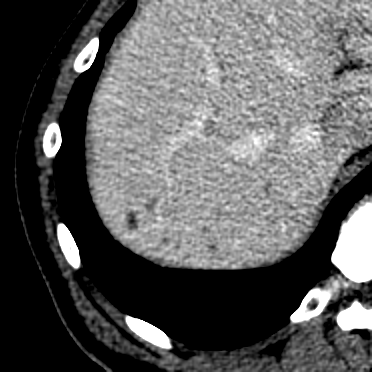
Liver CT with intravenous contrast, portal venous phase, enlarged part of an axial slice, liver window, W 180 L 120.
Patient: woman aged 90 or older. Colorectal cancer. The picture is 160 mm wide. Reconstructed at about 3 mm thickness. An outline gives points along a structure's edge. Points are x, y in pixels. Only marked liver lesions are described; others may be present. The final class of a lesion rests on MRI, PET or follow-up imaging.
Liver: A hypoattenuating lesion is seen in the right liver lobe; it measures about 8 mm on this slice. It is too small to characterize. Its edge follows 128,212 135,212 139,218 135,229 126,229 124,225 124,218.
IMPRESSION: Hypoattenuating lesion of 8 mm in the right liver lobe.
Outcome: On further imaging or long-term follow-up, it proved benign.